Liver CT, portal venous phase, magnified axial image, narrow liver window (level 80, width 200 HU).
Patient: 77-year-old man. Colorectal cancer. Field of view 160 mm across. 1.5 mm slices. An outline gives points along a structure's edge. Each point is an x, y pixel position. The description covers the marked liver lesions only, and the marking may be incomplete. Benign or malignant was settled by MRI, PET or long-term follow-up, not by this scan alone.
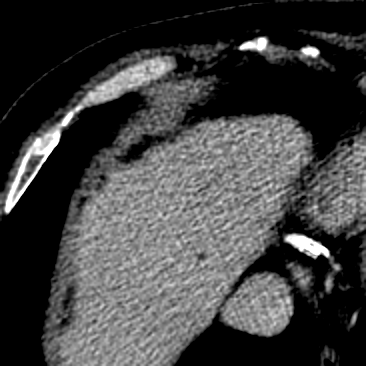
Findings: Hypoattenuating focal lesion in the liver, near the dome, about 0.7 x 0.5 cm. It is too small to characterize on this CT alone. Its outline runs through 200,250 207,252 209,259 196,263 196,254.
Summary: Hypoattenuating focal lesion in the liver, 0.7 cm on this slice.
Outcome: On further imaging or long-term follow-up, it proved benign.